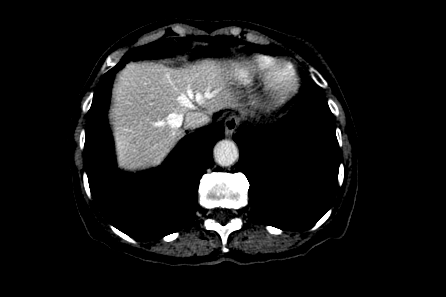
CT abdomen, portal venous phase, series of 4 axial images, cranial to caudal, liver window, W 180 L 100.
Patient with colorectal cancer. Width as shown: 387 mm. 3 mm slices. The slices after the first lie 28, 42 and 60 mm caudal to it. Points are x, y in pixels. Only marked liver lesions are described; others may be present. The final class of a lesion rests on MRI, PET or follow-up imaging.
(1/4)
No liver lesion is outlined on this slice. The liver measures about 120 HU.
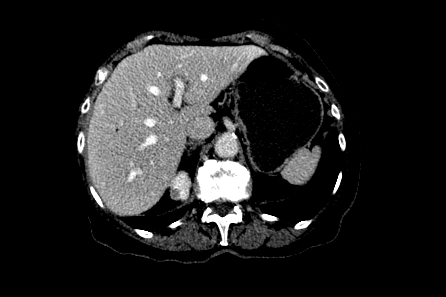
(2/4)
There is a hypoattenuating lesion in the right liver lobe, measuring about 4 mm. It is under 1 cm, too small to characterize on CT. Position: (117, 129).
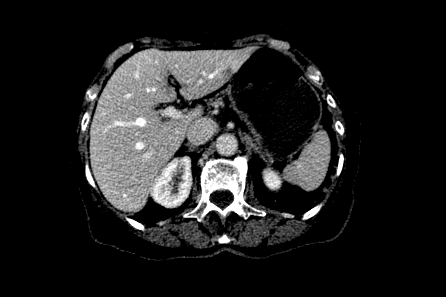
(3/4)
This slice shows an oval hypoattenuating lesion of about 12 by 8 mm in the left hepatic lobe. It measures about 85 HU relative to about 120 HU in the background liver. Location on the image: (226, 72).
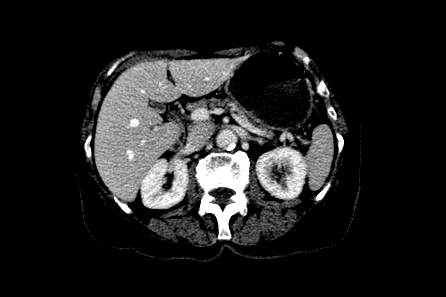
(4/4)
No focal liver lesion is marked on this slice. The liver measures about 120 HU.
Summary: The scan shows two marked liver lesions, one in each lobe. The larger has a longest axial diameter of 12 mm over all slices and a craniocaudal extent of 8 mm; its volume is about 0.44 mL.
Outcome: Both were classed as benign on MRI, PET or follow-up.